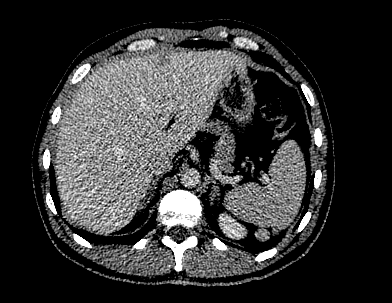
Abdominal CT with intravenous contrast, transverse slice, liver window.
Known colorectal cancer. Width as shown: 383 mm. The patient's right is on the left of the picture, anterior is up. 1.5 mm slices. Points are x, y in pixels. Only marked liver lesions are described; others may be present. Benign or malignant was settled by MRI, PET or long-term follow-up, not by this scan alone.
{"findings": "There is a round mildly hypoattenuating lesion in the left liver lobe, measuring about 14 x 12 mm.", "appearance": "It measures about 75 HU relative to about 90 HU in the background liver.", "position": "(163, 59).", "impression": "Round mildly hypoattenuating lesion in the left liver lobe, up to 14 mm here.", "outcome": "It was classed as malignant on MRI, PET or follow-up."}